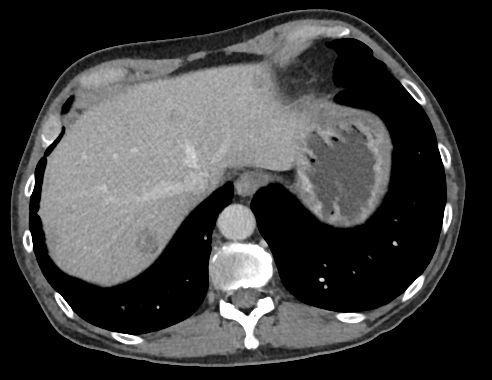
Liver CT, portal venous phase, series of 5 axial images, cranial to caudal, soft-tissue window, W 400 L 50.
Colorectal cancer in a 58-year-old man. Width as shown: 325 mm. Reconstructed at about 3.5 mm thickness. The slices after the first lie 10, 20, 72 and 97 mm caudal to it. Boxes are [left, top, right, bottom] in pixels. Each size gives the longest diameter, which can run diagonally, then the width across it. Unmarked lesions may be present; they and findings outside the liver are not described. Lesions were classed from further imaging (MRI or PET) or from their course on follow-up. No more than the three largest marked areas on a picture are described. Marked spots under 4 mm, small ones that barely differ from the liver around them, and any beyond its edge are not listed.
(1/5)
Three focal liver lesions are marked on this slice. (1) Heterogeneous lesion, 22 by 19 mm, in the right liver lobe, within [131, 224, 159, 255]. (2) 15 by 13 mm round mildly hypoattenuating lesion in the liver, about 85 HU, with the slice passing through its inferior margin, within [161, 107, 184, 127]. (3) Hypoattenuating lesion, 16 by 11 mm, about 75 HU, in the left lobe, within [250, 69, 268, 92]. Lesion 1 measures mostly 50 to 75 HU, relative to about 90 HU in the adjacent liver.
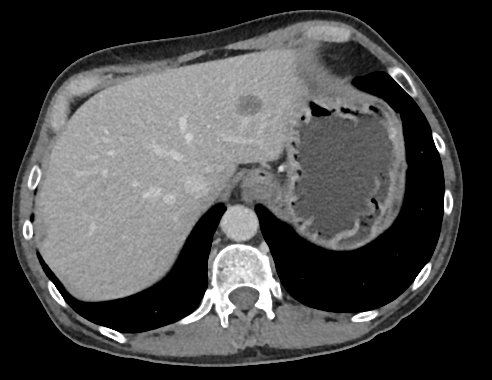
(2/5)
A hypoattenuating lesion is seen in the left hepatic lobe; it measures about 21 by 16 mm on this slice. It measures about 50 HU relative to about 105 HU in the background liver. It lies within [233, 94, 264, 117].
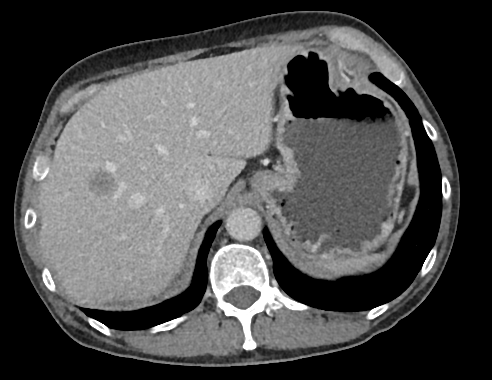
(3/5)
A rounded hypoattenuating lesion is seen in the right hepatic lobe; it measures about 21 by 19 mm on this slice. Its attenuation is about 65 HU; the background liver is about 105 HU. Position: [86, 170, 117, 196].
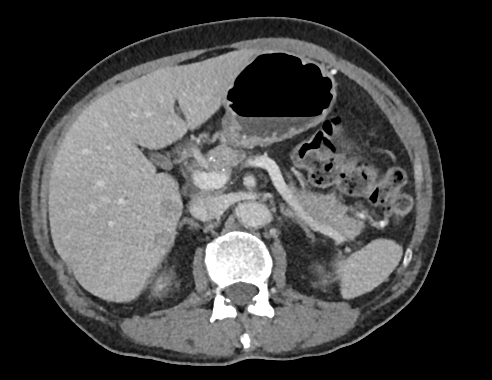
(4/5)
This slice shows two marked liver lesions. (1) 22 by 13 mm ovoid hypoattenuating focal lesion in the right liver lobe, subcapsular, within [146, 227, 174, 253]. (2) Hypoattenuating lesion, 18 by 14 mm, about 80 HU, in the right hepatic lobe, subcapsular, within [158, 196, 182, 219]. Lesion 1 measures about 85 HU relative to about 110 HU in the background liver.
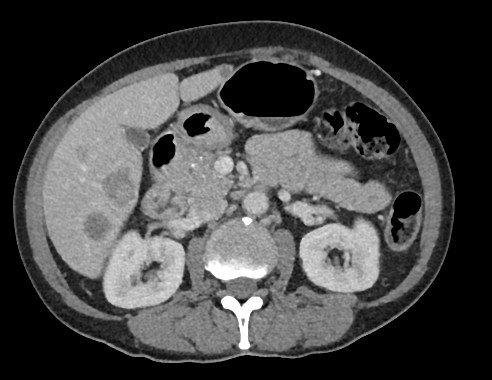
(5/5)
Four marked liver lesions are seen on this slice. (1) Heterogeneous focal lesion, 28 by 25 mm, in the right lobe, within [99, 166, 136, 206]. (2) Rounded hypoattenuating lesion, 22 by 21 mm, about 50 HU, in the right liver lobe, within [81, 209, 113, 241]. (3) Rounded hypoattenuating focal lesion, 12 by 11 mm, about 85 HU, in the right hepatic lobe, within [75, 143, 90, 160]. Lesion 1's attenuation varies from about 60 to 80 HU, relative to about 105 HU in the background liver.
Conclusion: More than 15 liver lesions are marked in the scan in both lobes. Over all its slices, the largest spans 26 mm transverse, 31 mm anteroposterior and 24 mm craniocaudal, volume about 7.4 mL.
Outcome: All of them were malignant.